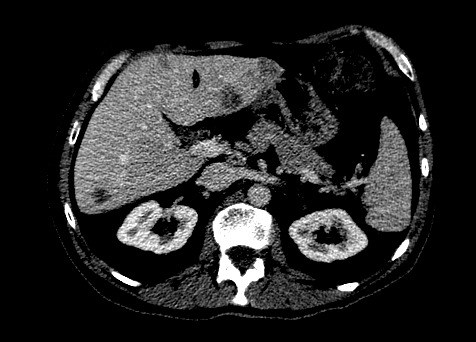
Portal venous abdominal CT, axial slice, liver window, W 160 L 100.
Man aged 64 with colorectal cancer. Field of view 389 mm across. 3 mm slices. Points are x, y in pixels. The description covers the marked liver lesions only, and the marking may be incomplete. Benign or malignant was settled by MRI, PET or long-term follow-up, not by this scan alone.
Liver: Four focal liver lesions are marked on this slice. (1) 18 x 18 mm hypoattenuating lesion in the left lobe, subcapsular, with the slice passing through its inferior margin, at (268, 70). (2) Round hypoattenuating lesion, 18 x 16 mm, about 55 HU, in the left liver lobe, at (231, 100). (3) Round hypoattenuating lesion, 14 x 13 mm, about 50 HU, in the right liver lobe, at (101, 196). (4) 8 x 5 mm hypoattenuating lesion in the liver, at (163, 63). Lesion 4 is too small to characterize. Lesion 1 has about 20 HU lower attenuation than the adjacent liver (70 versus 90 HU).
Conclusion: Four liver lesions in both lobes, the largest 18 mm on this slice. All are hypoattenuating to the liver.
Outcome: On further imaging or long-term follow-up, all of them proved benign.